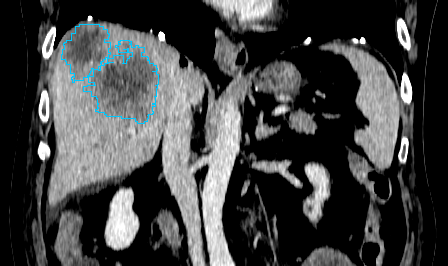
Portal venous abdominal CT, coronal reformatted image, narrow liver window (level 50, width 150 HU).
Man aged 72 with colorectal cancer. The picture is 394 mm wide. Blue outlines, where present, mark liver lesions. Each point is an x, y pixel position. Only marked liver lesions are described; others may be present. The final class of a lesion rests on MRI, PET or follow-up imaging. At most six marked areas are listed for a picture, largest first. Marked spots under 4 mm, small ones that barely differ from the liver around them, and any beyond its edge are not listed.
{"findings": "One marked liver lesion is cut in two separate parts on this plane. (1) 75 x 67 mm heterogeneous lesion in the right lobe, at (127, 90). (2) Heterogeneous mass lesion, 55 x 40 mm, mostly 20 to 55 HU, in the right liver lobe, at (87, 49).", "appearance": "Part 1's attenuation varies from about 25 to 55 HU, relative to about 70 HU in the background liver.", "outcome": "On further imaging or long-term follow-up, the lesion proved malignant."}